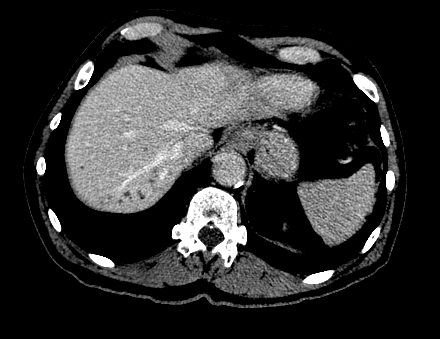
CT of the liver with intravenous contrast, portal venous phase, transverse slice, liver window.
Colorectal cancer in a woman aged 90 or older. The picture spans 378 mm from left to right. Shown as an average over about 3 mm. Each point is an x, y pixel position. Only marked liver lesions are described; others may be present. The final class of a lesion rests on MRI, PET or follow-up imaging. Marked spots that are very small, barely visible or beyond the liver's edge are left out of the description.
Findings: This slice shows at least six marked liver lesions. (1) Hypoattenuating lesion, 8 x 6 mm, in the liver, at (170, 172). (2) 8 x 4 mm hypoattenuating focal lesion in the right liver lobe, at (141, 196). (3) 7 x 4 mm hypoattenuating focal lesion in the right hepatic lobe, at (119, 201). (4) Hypoattenuating lesion, 6 x 4 mm, in the right liver lobe, at (127, 194). (5) 6 x 4 mm hypoattenuating lesion in the right liver lobe, at (80, 167). (6) 6 x 4 mm hypoattenuating focal lesion in the right hepatic lobe, at (110, 197). Lesions 2, 3, 4, 5 and 6 are too small to characterize on this CT alone.
Conclusion: Multiple liver lesions, up to 8 mm here. All are hypoattenuating to the liver.
Outcome: All of them proved benign.